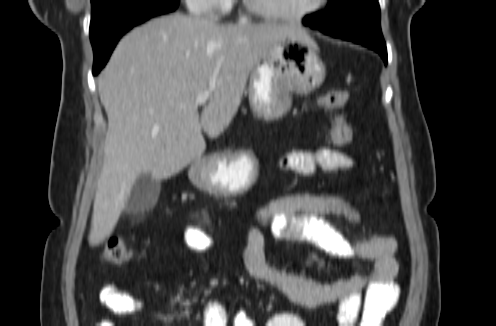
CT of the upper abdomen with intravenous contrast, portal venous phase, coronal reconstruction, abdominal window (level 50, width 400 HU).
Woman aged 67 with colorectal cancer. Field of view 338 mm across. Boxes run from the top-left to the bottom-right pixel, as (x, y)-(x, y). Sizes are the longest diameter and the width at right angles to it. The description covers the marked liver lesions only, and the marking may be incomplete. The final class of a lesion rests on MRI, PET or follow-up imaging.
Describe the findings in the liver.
No focal liver lesion is marked on this plane. Liver attenuation is about 90 HU.